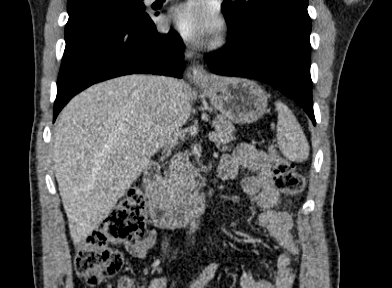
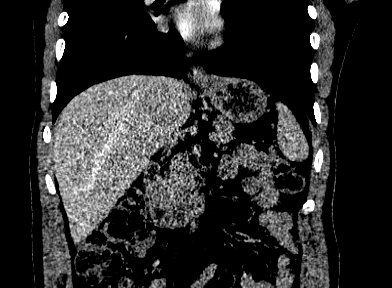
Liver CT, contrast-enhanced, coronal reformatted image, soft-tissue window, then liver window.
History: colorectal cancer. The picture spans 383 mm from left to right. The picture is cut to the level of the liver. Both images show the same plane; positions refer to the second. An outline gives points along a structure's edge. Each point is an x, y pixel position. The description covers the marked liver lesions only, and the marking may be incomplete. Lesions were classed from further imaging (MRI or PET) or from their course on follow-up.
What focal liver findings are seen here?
Mildly hypoattenuating lesion in the liver, about 15 by 9 mm.
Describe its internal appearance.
It has about 20 HU lower attenuation than the adjacent liver (65 versus 85 HU).
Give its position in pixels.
Outline: 166,114 178,114 180,115 180,119 178,119 177,121 168,121 167,119 168,117 166,116.
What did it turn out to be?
Malignant.